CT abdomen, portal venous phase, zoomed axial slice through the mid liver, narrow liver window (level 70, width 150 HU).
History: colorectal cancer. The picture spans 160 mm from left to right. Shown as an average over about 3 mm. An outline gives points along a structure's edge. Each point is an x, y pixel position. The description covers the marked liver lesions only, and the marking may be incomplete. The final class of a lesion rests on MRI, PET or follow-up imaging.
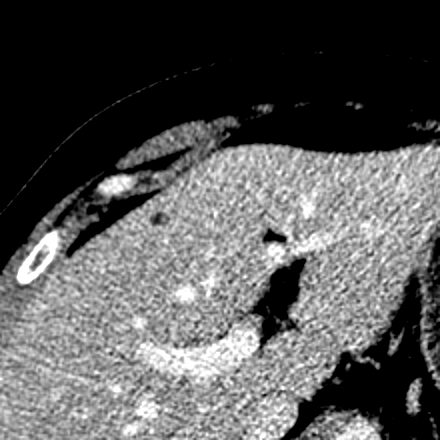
A hypoattenuating lesion is seen in the liver; it measures about 8 mm on this slice. It is under 1 cm, too small to characterize on CT. Outline: (156, 208) (167, 214) (167, 225) (156, 227) (148, 221). It was classed as benign on MRI, PET or follow-up.